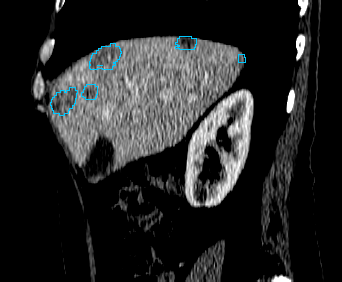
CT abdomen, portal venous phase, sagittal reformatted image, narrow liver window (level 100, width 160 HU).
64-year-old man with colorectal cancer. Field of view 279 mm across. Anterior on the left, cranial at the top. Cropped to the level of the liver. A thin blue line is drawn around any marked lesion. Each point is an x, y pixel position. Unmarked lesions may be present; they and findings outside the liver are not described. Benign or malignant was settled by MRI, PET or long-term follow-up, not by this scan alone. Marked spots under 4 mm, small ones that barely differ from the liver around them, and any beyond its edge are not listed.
Findings: At least four marked liver lesions are seen on this plane. (1) Hypoattenuating lesion, 29 x 19 mm, in the liver, subcapsular, at (106, 56). (2) Hypoattenuating focal lesion, 26 x 17 mm, about 80 HU, in the liver, at (62, 102). (3) 17 x 11 mm hypoattenuating focal lesion in the right liver lobe, subcapsular, about 50 HU, at (185, 42). (4) 11 x 9 mm hypoattenuating lesion in the liver, about 75 HU, at (90, 92). Lesion 1 has about 25 HU lower attenuation than the background liver (80 versus 105 HU).
Summary: Multiple liver lesions, up to 29 mm here. All are hypoattenuating to the liver.
Outcome: All of them were classed as benign on MRI, PET or follow-up.